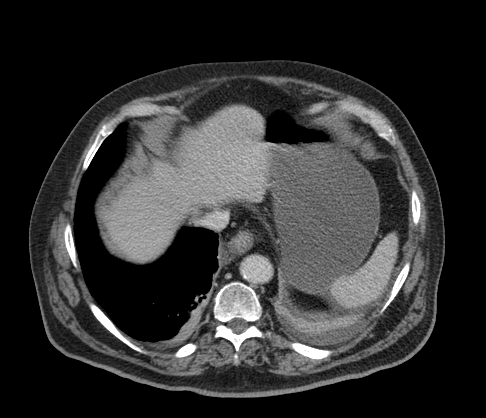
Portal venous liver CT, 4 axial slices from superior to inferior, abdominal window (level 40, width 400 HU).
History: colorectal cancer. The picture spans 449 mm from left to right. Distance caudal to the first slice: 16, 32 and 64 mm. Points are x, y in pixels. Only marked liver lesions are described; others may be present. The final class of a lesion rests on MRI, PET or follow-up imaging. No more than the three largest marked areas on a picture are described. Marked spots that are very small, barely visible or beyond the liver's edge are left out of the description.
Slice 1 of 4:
No liver lesion was outlined on this slice. Liver attenuation is about 85 HU.
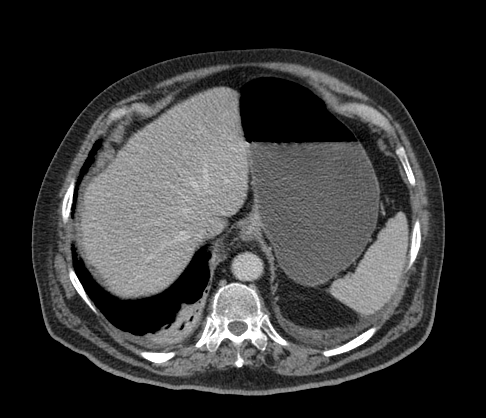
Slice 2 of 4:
No focal lesion was marked in the liver shown. Liver attenuation is about 80 HU.
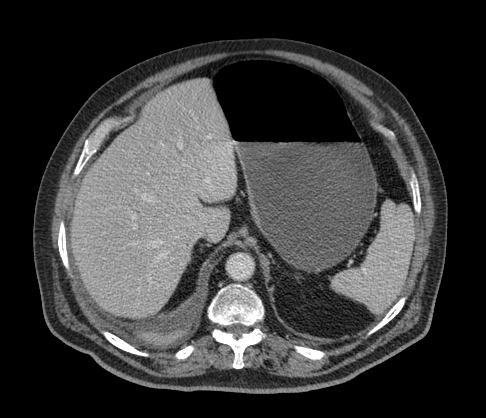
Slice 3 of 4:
No focal liver lesion is marked on this slice. The liver measures about 85 HU.
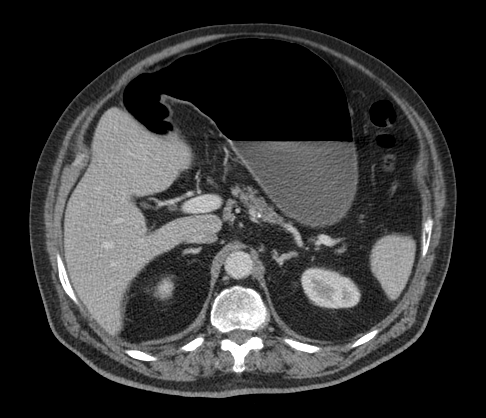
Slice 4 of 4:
No liver lesion is outlined on this slice. The liver measures about 90 HU.
Impression: No focal liver lesion is marked in this scan.